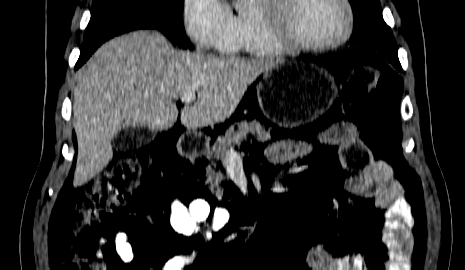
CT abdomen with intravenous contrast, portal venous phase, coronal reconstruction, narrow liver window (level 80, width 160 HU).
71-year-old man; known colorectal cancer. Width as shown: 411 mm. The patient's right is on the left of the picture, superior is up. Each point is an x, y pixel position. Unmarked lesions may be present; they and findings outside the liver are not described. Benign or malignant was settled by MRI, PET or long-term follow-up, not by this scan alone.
No focal lesion was marked in the liver shown. Liver attenuation is about 85 HU.